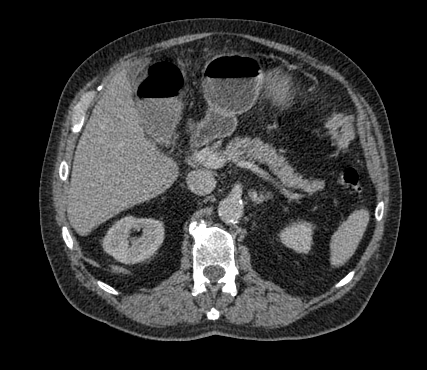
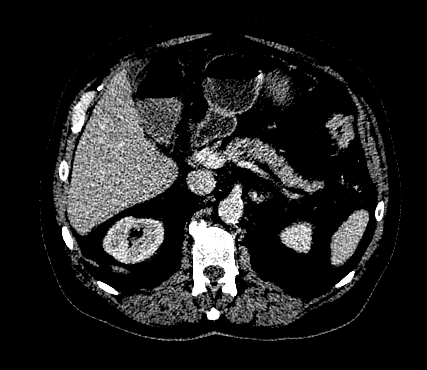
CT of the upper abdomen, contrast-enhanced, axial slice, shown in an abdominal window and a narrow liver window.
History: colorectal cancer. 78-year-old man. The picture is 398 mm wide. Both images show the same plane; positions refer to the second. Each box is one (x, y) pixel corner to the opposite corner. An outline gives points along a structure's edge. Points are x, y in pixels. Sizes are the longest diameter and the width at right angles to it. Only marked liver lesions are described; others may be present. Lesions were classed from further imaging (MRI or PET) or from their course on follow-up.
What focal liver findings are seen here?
No focal lesion was marked in the liver shown.